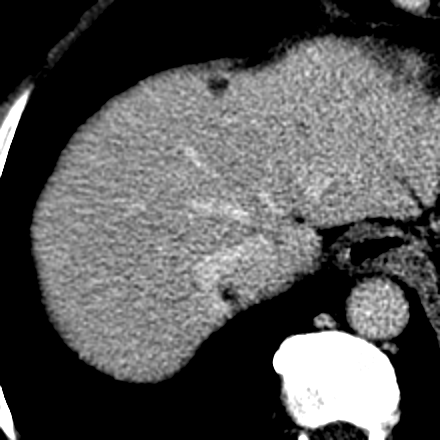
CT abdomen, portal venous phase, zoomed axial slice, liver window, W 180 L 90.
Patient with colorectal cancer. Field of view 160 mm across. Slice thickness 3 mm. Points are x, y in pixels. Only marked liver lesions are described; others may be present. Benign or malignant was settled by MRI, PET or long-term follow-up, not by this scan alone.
Liver: This slice shows two marked liver lesions. (1) 9 mm hypoattenuating lesion in the liver, at (230, 296). (2) Hypoattenuating lesion, 9 by 6 mm, in the liver, at (216, 85). They are too small to characterize on this CT alone.
IMPRESSION: Two liver lesions, the larger 9 mm on this slice.
Outcome: MRI, PET or follow-up imaging showed both to be benign.